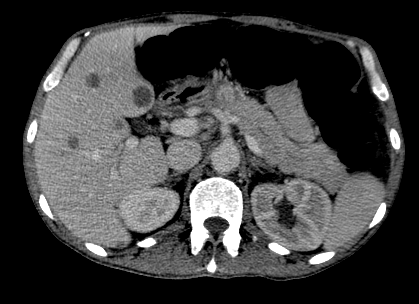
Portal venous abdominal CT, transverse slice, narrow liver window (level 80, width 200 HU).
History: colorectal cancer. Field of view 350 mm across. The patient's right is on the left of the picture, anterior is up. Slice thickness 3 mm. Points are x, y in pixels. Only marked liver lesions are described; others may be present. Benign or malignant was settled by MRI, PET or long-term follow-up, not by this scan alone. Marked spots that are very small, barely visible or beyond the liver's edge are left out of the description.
Description: At least three marked liver lesions are seen on this slice. (1) 19 x 17 mm rounded hypoattenuating lesion in the liver, at (142, 96). (2) 14 x 13 mm rounded hypoattenuating lesion in the right lobe, at (93, 80). (3) 11 x 10 mm round hypoattenuating focal lesion in the right liver lobe, at (74, 142). Lesion 1's attenuation is about 35 HU; the background liver is about 80 HU.
Impression: Multiple liver lesions, up to 19 mm here. All are hypoattenuating to the liver.
Final classification: All of them were malignant.